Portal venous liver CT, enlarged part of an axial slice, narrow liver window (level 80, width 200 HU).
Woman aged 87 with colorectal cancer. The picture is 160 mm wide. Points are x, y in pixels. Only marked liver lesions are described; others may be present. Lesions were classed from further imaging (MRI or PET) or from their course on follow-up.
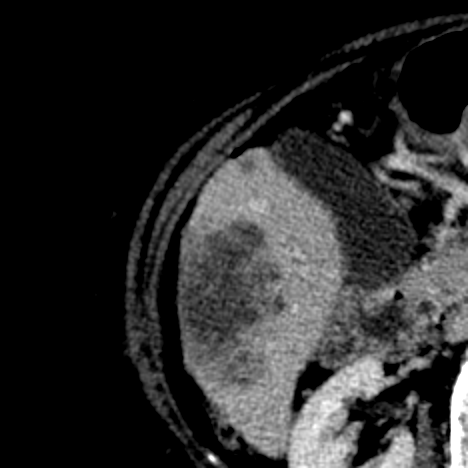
This slice shows two marked liver lesions. (1) 58 by 37 mm heterogeneous lesion in the right hepatic lobe, extending to the liver capsule, at (230, 305). (2) 7 mm hypoattenuating lesion in the right liver lobe, subcapsular, at (248, 166). Lesion 2 is too small to characterize on this CT alone. Most of lesion 1 measures between 25 and 65 HU, relative to about 95 HU in the background liver. MRI, PET or follow-up imaging showed both to be malignant.